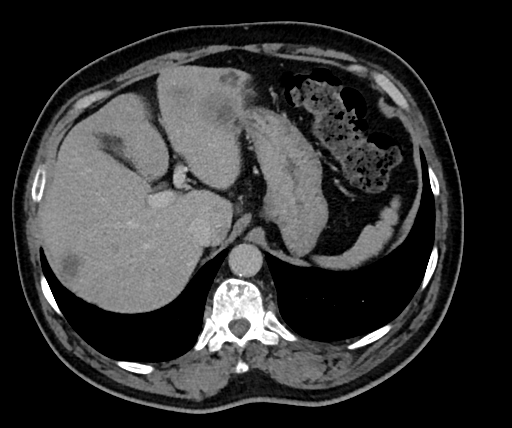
Liver CT, portal venous phase, axial, coronal and sagittal views through a lesion, abdominal window (level 60, width 360 HU).
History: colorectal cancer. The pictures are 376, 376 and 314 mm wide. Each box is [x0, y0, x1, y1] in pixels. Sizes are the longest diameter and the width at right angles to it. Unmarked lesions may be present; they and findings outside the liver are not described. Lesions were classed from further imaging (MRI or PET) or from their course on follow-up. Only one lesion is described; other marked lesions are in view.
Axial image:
A round heterogeneous lesion is seen in the left liver lobe; it measures about 32 x 28 mm on this slice. Its attenuation varies from about 30 to 55 HU, relative to about 75 HU in the background liver. Its bounding box is [198, 90, 239, 128].
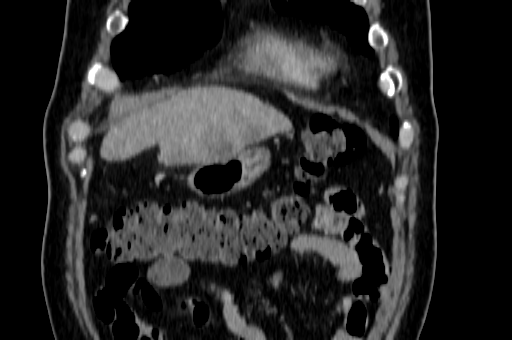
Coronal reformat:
31 x 14 mm. Position: [198, 139, 239, 157].
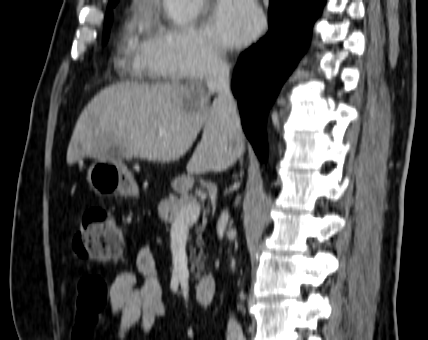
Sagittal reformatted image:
27 x 14 mm. It lies within [91, 139, 127, 157].
Summary: Over all its slices, the lesion spans 35 mm transverse, 31 mm anteroposterior and 14 mm craniocaudal, volume about 6.5 mL.
Final class: Malignant lesion.